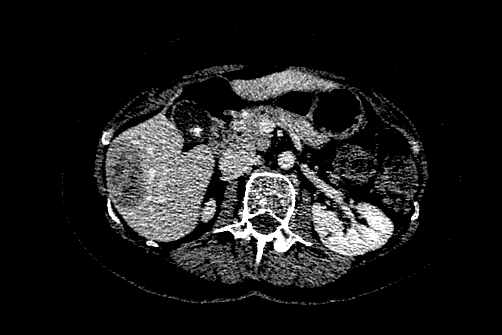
Liver CT with intravenous contrast, portal venous phase, axial slice, liver window.
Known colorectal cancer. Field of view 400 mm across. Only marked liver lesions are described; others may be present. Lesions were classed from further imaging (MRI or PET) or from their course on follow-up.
Description: This slice shows a hypoattenuating lesion of about 54 by 34 mm in the right lobe. It has about 35 HU lower attenuation than the background liver (75 versus 110 HU).
IMPRESSION: Hypoattenuating lesion of 54 mm in the right lobe.
Outcome: MRI, PET or follow-up imaging showed it to be malignant.